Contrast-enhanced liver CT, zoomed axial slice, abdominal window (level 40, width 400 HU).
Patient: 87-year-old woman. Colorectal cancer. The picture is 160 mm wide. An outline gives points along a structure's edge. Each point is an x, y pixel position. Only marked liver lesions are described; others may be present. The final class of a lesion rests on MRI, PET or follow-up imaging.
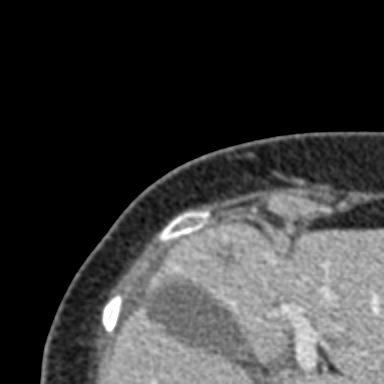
This slice shows a hypoattenuating lesion of about 1.2 x 0.9 cm in the liver. Its attenuation is about 55 HU; the background liver is about 100 HU. Its edge follows 226,244 229,244 231,251 241,258 239,267 227,273 216,257. It was classed as benign.